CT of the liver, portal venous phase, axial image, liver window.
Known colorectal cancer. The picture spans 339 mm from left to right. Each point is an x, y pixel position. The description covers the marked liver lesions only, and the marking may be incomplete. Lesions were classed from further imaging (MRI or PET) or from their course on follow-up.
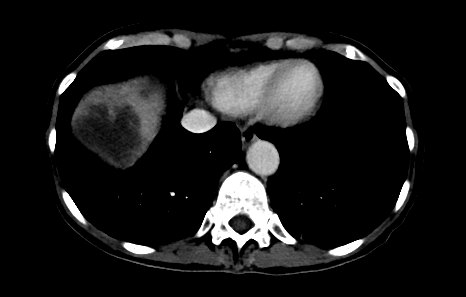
Findings: This slice shows two marked areas that are joined on neighboring slices. (1) 54 x 45 mm hypoattenuating lesion in the right liver lobe, extending to the liver capsule, with the slice passing through its superior margin, at (108, 134). (2) 23 x 19 mm hypoattenuating lesion in the liver, subcapsular, about 30 HU, with the slice passing through its superior margin, at (154, 84). Part 1's attenuation is about 25 HU; the background liver is about 125 HU.
Outcome: On further imaging or long-term follow-up, the lesion proved malignant.